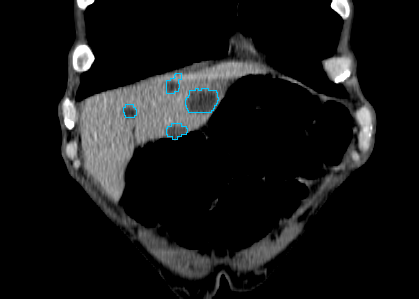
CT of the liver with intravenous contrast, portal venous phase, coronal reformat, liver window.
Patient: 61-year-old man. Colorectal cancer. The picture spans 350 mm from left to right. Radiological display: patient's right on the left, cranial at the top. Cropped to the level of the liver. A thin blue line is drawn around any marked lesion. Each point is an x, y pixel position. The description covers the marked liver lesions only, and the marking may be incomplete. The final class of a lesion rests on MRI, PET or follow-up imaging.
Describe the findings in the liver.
This plane shows four marked liver lesions.
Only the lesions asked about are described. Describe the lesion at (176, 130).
Hypoattenuating lesion in the left lobe, subcapsular, about 17 by 11 mm. It has about 45 HU lower attenuation than the background liver (45 versus 90 HU). It proved to be malignant.
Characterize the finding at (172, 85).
Hypoattenuating lesion in the left liver lobe, about 19 by 10 mm. Its attenuation is about 40 HU; the background liver is about 90 HU. It proved malignant.
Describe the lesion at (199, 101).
Rounded hypoattenuating lesion in the left lobe, about 28 by 24 mm. Its attenuation is about 35 HU; the background liver is about 85 HU. It was classed as malignant.